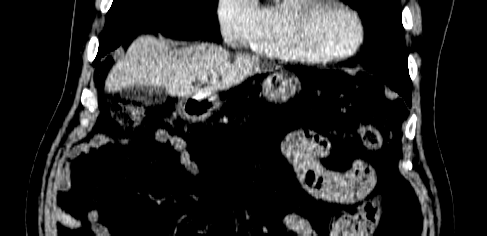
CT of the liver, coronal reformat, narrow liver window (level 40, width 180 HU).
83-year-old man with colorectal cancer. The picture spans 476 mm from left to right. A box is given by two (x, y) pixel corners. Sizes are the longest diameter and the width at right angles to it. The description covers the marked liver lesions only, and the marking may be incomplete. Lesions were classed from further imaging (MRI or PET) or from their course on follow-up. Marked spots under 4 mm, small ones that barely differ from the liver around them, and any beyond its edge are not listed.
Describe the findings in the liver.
This plane shows at least four marked liver lesions.
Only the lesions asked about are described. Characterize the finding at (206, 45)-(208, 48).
Hypoattenuating lesion in the liver, about 0.4 cm. It is under 1 cm, too small to characterize on CT. It was classed as benign on MRI, PET or follow-up.
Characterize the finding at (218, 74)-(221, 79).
Hypoattenuating lesion in the left liver lobe, about 0.7 x 0.4 cm. It proved benign.
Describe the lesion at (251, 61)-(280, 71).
Hypoattenuating lesion in the left liver lobe, subcapsular, about 2.9 x 1.1 cm. It has about 60 HU lower attenuation than the background liver (10 versus 70 HU). It was classed as benign.